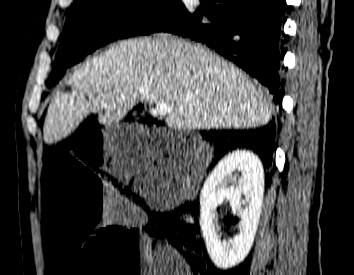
CT of the upper abdomen with intravenous contrast, portal venous phase, sagittal reformat, narrow liver window (level 60, width 180 HU).
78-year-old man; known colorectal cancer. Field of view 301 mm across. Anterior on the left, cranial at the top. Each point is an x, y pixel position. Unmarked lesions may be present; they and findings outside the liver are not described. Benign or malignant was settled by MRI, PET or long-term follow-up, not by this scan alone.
There is an oval markedly hypoattenuating focal lesion in the liver, measuring about 11 x 8 mm. It has about 80 HU lower attenuation than the background liver (10 versus 90 HU). Its margin is well defined. Position: (66, 89). It proved benign.